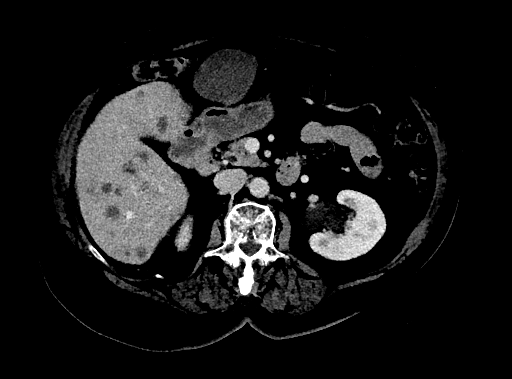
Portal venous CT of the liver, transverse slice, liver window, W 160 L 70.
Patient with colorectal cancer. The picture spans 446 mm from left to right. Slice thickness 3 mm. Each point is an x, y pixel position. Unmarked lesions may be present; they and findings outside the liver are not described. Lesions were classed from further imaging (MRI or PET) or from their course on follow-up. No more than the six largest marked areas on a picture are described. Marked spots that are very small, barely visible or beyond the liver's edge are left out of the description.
Findings: At least seven marked liver lesions are seen on this slice. (1) Hypoattenuating mass lesion, 59 by 48 mm, in the left lobe, extending to the liver capsule, at (225, 76). (2) 13 by 12 mm round hypoattenuating lesion in the right lobe, about 40 HU, at (113, 212). (3) Rounded hypoattenuating lesion, 13 by 11 mm, about 50 HU, in the right liver lobe, at (144, 158). (4) 14 by 10 mm oval hypoattenuating lesion in the liver, about 40 HU, at (162, 125). (5) 12 by 10 mm hypoattenuating lesion in the right lobe, about 45 HU, at (141, 252). (6) 11 by 10 mm round hypoattenuating lesion in the right hepatic lobe, about 30 HU, at (130, 169). Lesion 1 measures about 20 HU relative to about 80 HU in the background liver.
Summary: Multiple liver lesions in both lobes, up to 59 mm here. All are hypoattenuating to the liver.
Outcome: All of them proved malignant.